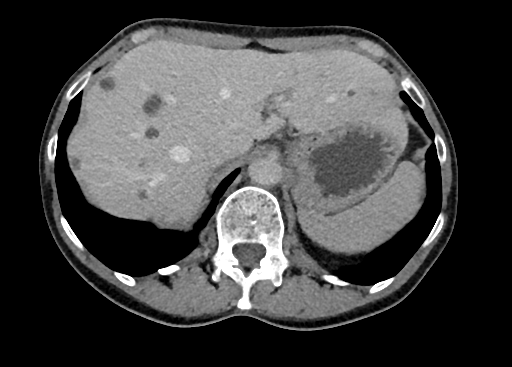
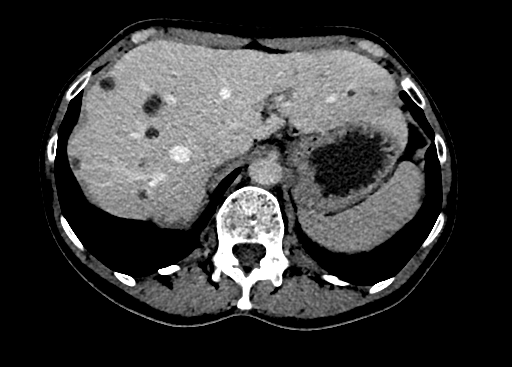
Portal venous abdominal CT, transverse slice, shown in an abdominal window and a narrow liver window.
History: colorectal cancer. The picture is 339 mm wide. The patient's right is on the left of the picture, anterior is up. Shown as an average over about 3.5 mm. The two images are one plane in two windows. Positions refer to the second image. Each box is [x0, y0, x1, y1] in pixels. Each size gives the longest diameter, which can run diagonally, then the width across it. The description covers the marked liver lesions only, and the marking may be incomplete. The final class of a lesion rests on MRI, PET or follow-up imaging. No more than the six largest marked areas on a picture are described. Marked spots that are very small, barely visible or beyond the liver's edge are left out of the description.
This slice shows at least eight marked liver lesions. (1) Markedly hypoattenuating lesion, 1.2 x 1.0 cm, in the liver, within [144, 95, 161, 112]. (2) 0.9 cm hypoattenuating focal lesion in the right lobe, within [145, 126, 158, 138]. (3) 0.9 x 0.7 cm hypoattenuating lesion in the right hepatic lobe, anteriorly, within [100, 78, 113, 88]. (4) Hypoattenuating focal lesion, 0.8 cm, in the right lobe, subcapsular, within [71, 158, 80, 169]. (5) 0.8 cm hypoattenuating lesion in the right lobe, posteriorly, within [137, 189, 147, 200]. (6) Hypoattenuating lesion, 0.7 cm, in the liver, within [261, 109, 269, 119]. Lesion 2 is too small to characterize. Lesion 1 has about 90 HU lower attenuation than the background liver (15 versus 105 HU). It is well defined. All of them were classed as benign on MRI, PET or follow-up.